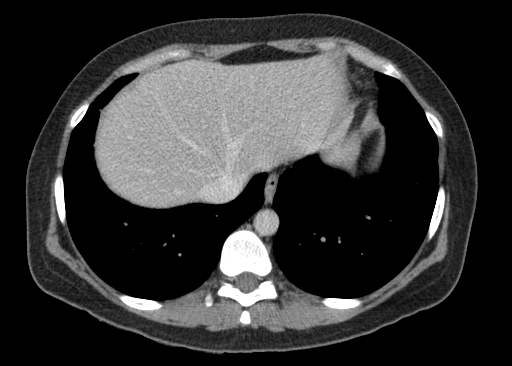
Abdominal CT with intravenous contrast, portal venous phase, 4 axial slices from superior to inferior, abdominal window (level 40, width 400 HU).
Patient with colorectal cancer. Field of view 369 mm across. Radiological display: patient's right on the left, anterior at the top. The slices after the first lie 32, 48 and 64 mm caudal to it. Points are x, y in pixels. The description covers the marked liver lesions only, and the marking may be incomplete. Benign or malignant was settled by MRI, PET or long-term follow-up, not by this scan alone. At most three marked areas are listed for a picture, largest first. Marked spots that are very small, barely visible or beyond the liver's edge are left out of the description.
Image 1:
No focal liver lesion is marked on this slice. Liver attenuation is about 100 HU.
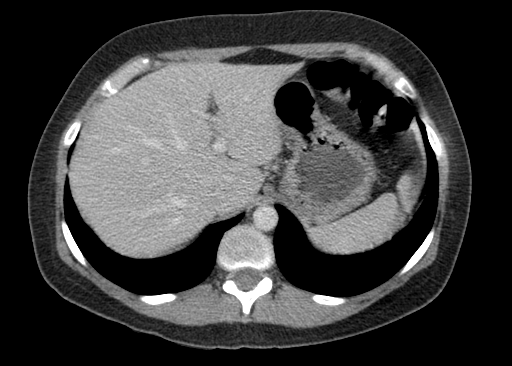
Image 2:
No focal lesion was marked in the liver shown. The liver measures about 105 HU.
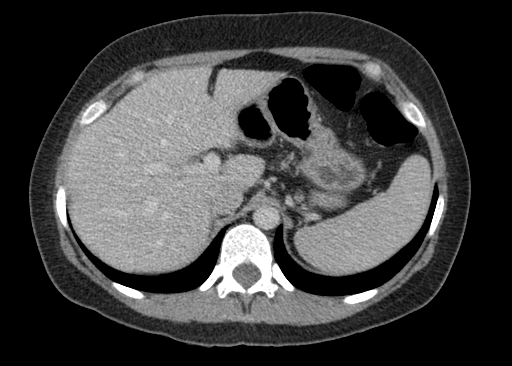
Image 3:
No focal liver lesion is marked on this slice. Liver attenuation is about 100 HU.
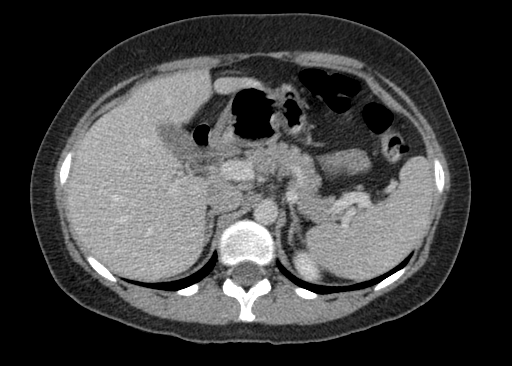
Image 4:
No liver lesion is outlined on this slice. The liver measures about 105 HU.
Summary: No focal liver lesion is marked in this scan.